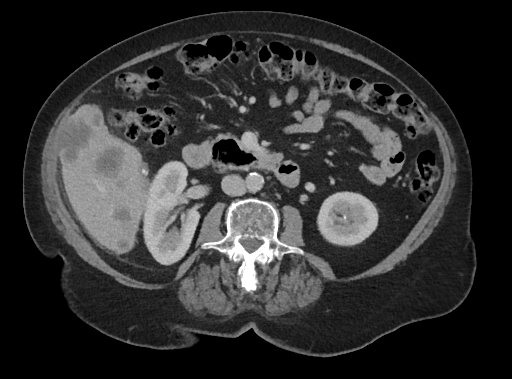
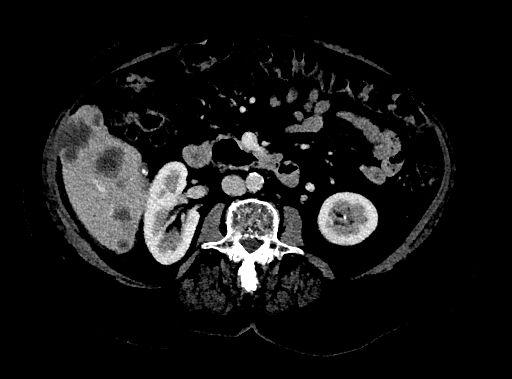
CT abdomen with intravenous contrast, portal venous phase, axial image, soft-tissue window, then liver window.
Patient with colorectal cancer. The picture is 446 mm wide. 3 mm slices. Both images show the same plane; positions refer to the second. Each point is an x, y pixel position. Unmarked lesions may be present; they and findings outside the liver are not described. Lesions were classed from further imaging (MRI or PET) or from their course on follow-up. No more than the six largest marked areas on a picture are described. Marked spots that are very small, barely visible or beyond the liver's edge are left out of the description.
FINDINGS: This slice shows at least six marked liver lesions. (1) 4.0 x 2.4 cm hypoattenuating mass lesion in the right lobe, at (77, 136). (2) Heterogeneous lesion, 2.9 x 2.7 cm, mostly 20 to 45 HU, in the right hepatic lobe, at (110, 163). (3) 1.8 x 1.4 cm heterogeneous focal lesion in the right hepatic lobe, mostly 30 to 55 HU, at (123, 215). (4) Ovoid mildly hypoattenuating lesion, 1.2 x 0.8 cm, about 65 HU, in the right lobe, subcapsular, at (144, 168). (5) Hypoattenuating focal lesion, 1.0 x 0.7 cm, in the right liver lobe, at (122, 245). (6) 1.0 x 0.6 cm hypoattenuating focal lesion in the right hepatic lobe, at (97, 121). Lesion 1 has about 45 HU lower attenuation than the background liver (30 versus 75 HU).
IMPRESSION: Multiple liver lesions in the right lobe, up to 4.0 cm here.
Outcome: MRI, PET or follow-up imaging showed all of them to be malignant.